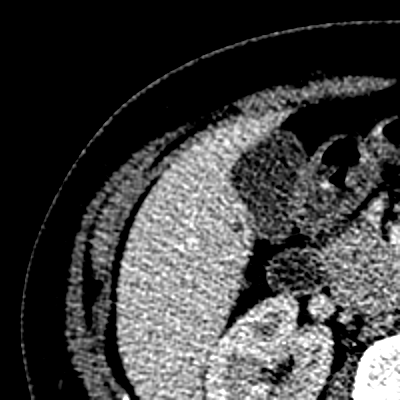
Abdominal CT, portal venous phase, enlarged axial view, narrow liver window (level 70, width 180 HU).
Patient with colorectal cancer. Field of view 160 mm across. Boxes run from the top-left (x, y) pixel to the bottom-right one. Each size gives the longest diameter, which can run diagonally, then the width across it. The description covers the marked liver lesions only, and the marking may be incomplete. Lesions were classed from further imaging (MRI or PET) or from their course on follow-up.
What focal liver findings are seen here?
This slice shows a hypoattenuating lesion of about 7 by 5 mm in the right hepatic lobe.
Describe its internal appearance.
It is under 1 cm, too small to characterize on CT.
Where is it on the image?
Its bounding box is (230, 220) to (245, 231).
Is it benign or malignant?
On further imaging or long-term follow-up, it proved benign.